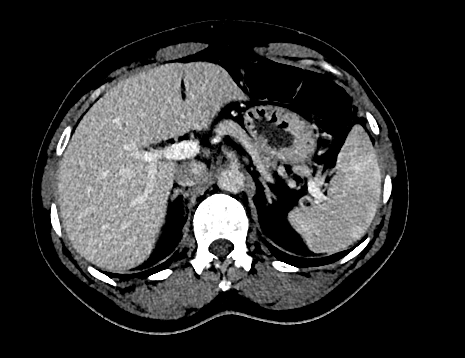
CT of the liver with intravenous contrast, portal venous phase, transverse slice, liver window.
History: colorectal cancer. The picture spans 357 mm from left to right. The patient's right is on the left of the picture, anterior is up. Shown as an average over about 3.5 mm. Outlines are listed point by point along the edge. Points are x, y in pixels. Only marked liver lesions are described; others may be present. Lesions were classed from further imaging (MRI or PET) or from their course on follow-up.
Description: There is a hypoattenuating focal lesion in the right liver lobe, measuring about 6 x 3 mm. It is too small to characterize. Outline: (124, 122) (126, 125) (124, 127) (121, 127).
IMPRESSION: Hypoattenuating focal lesion in the right liver lobe, 6 mm on this slice.
Outcome: MRI, PET or follow-up imaging showed it to be benign.